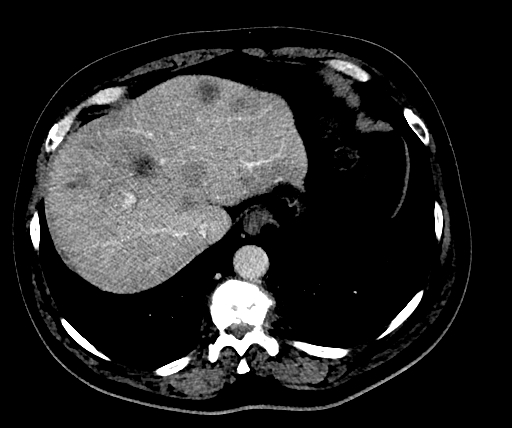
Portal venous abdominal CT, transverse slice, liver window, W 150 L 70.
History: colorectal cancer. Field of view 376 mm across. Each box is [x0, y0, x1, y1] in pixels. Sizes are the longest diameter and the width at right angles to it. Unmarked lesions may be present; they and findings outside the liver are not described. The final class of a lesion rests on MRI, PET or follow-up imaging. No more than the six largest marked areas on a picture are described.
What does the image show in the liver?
This slice shows four marked liver lesions. (1) 1.9 x 1.5 cm oval mildly hypoattenuating lesion in the liver, within [184, 166, 204, 187]. (2) 1.7 x 1.4 cm rounded hypoattenuating lesion in the liver, within [136, 154, 156, 177]. (3) Oval hypoattenuating lesion, 1.8 x 1.3 cm, in the left hepatic lobe, within [201, 80, 219, 104]. (4) 1.6 x 1.1 cm mildly hypoattenuating lesion in the right liver lobe, within [69, 171, 88, 187].
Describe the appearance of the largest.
Lesion 1 measures about 70 HU relative to about 80 HU in the background liver.
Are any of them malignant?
MRI, PET or follow-up imaging showed all of them to be malignant.